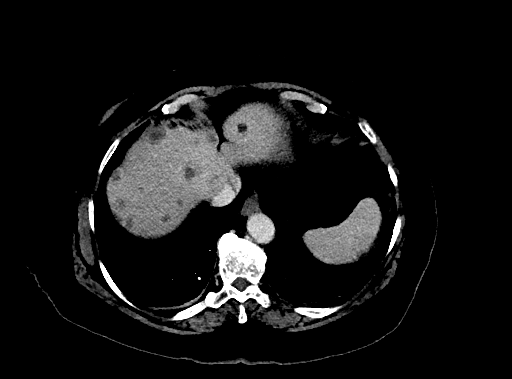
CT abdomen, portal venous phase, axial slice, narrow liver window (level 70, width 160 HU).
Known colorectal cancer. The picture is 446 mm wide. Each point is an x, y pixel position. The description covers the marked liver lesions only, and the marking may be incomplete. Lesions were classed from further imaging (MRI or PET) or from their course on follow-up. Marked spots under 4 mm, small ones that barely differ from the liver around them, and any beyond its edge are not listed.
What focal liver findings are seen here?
At least eight marked areas are seen in the liver on this slice.
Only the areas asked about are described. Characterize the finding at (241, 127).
Rounded markedly hypoattenuating focal lesion in the left liver lobe, about 1.0 x 0.9 cm. Its attenuation is about 10 HU; the background liver is about 80 HU. It is well defined. It proved benign.
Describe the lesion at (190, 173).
Hypoattenuating lesion in the liver, about 1.1 x 0.9 cm. It has about 40 HU lower attenuation than the background liver (40 versus 80 HU). It was classed as malignant.
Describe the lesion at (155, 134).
Hypoattenuating lesion in the liver, subcapsular, about 1.8 x 1.5 cm. It has about 35 HU lower attenuation than the background liver (40 versus 75 HU). It proved malignant.